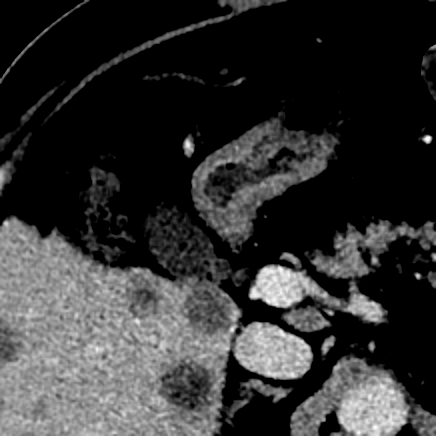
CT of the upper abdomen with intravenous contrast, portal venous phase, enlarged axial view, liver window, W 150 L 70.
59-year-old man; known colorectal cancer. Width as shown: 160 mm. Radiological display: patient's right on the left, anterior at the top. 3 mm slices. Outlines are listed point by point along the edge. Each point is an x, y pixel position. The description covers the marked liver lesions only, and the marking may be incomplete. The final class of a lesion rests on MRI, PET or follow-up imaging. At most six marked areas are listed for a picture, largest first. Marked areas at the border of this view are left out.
- Findings: At least four marked areas are seen in the liver on this slice. Areas 2 and 3 join outside this slice. (1) 20 by 18 mm round hypoattenuating lesion in the right hepatic lobe, outline 188,358 205,366 215,376 209,403 201,409 190,409 174,403 162,393 164,376. (2) Round hypoattenuating lesion, 18 by 16 mm, about 40 HU, in the liver, outline 202,286 221,294 231,308 227,325 219,331 198,331 186,319 184,302. (3) 15 by 14 mm rounded hypoattenuating focal lesion in the right hepatic lobe, about 50 HU, outline 136,278 145,278 165,290 163,307 155,315 145,319 138,319 130,313 130,288. (4) Hypoattenuating lesion, 7 mm, in the right liver lobe, posteriorly, outline 38,398 41,398 47,408 43,417 32,415 32,408. Area 4 is too small to characterize.
- Appearance: Area 1's attenuation is about 30 HU; the background liver is about 80 HU.
- Impression: Multiple liver lesions, up to 20 mm here. All are hypoattenuating to the liver.
- Outcome: All of them were classed as malignant on MRI, PET or follow-up.